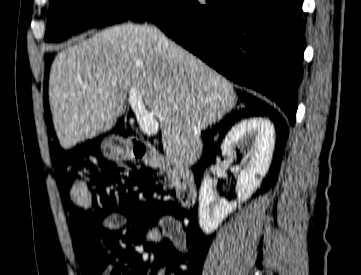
Portal venous liver CT, sagittal reconstruction, liver window.
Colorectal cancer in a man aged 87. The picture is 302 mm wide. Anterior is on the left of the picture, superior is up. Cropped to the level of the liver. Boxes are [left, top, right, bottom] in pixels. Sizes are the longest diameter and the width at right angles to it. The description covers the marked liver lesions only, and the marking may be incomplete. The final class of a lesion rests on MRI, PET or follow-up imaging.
Description: No focal lesion was marked in the liver shown.